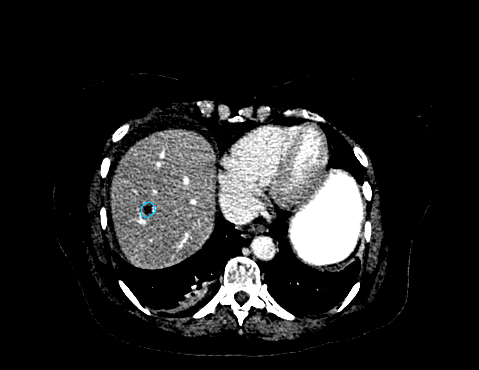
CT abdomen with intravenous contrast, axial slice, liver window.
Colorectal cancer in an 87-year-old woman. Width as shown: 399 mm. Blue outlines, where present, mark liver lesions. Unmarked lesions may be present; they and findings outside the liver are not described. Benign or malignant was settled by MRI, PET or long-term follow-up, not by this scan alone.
There is a hypoattenuating lesion in the right liver lobe, measuring about 12 by 10 mm. It measures about 20 HU relative to about 85 HU in the background liver. Its margin is well defined. It proved benign.